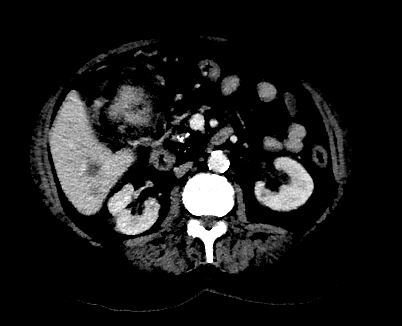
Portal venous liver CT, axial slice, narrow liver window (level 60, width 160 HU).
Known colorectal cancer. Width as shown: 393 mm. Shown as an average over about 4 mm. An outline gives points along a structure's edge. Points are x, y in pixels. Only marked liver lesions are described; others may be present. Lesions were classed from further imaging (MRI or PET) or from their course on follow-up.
FINDINGS: This slice shows two marked liver lesions. (1) Hypoattenuating lesion, 1.9 x 1.6 cm, in the right liver lobe, outline (93, 160) (96, 160) (101, 165) (101, 169) (96, 177) (85, 176) (84, 175) (85, 167) (89, 162) (94, 162) (95, 161). (2) Rounded hypoattenuating lesion, 1.1 x 1.0 cm, about 65 HU, in the right liver lobe, outline (93, 187) (97, 187) (97, 191) (99, 193) (97, 195) (91, 196) (88, 194) (88, 190). Lesion 1's attenuation is about 40 HU; the background liver is about 85 HU.
Summary: Two liver lesions in the right lobe, the larger 1.9 cm on this slice.
Outcome: MRI, PET or follow-up imaging showed both to be benign.